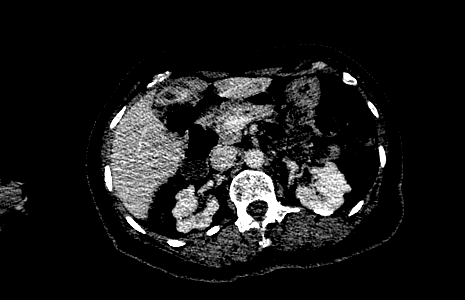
Abdominal CT with intravenous contrast, portal venous phase, axial image, narrow liver window (level 90, width 150 HU).
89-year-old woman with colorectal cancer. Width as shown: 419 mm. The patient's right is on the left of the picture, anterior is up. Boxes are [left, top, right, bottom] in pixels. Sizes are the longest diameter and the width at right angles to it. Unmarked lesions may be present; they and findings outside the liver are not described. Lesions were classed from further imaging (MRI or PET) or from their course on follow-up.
Findings: Hypoattenuating focal lesion in the left hepatic lobe, subcapsular, about 1.4 x 1.0 cm. This is a slice through the inferior margin of the lesion. Its attenuation is about 85 HU; the background liver is about 105 HU. Location on the image: [251, 79, 265, 91].
Impression: Hypoattenuating focal lesion of 1.4 cm in the left hepatic lobe.
Outcome: On further imaging or long-term follow-up, it proved malignant.